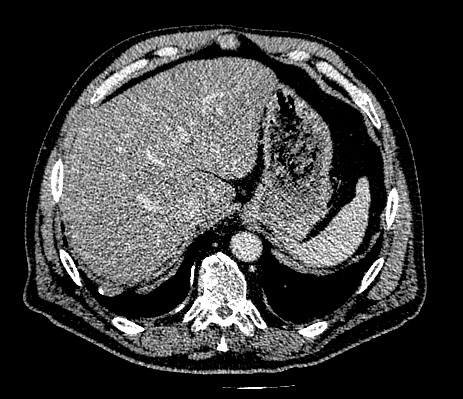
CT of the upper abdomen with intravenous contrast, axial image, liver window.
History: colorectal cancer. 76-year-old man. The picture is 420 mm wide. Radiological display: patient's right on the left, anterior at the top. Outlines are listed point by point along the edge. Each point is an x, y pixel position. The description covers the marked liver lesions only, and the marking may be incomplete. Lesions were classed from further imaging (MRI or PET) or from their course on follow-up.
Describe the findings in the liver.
No focal lesion was marked in the liver shown.